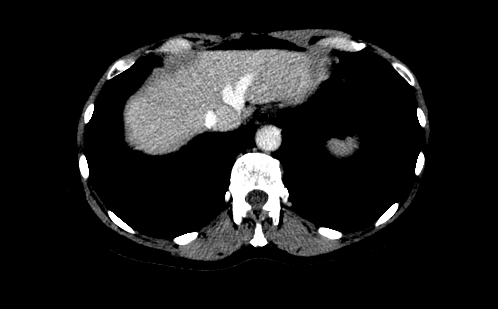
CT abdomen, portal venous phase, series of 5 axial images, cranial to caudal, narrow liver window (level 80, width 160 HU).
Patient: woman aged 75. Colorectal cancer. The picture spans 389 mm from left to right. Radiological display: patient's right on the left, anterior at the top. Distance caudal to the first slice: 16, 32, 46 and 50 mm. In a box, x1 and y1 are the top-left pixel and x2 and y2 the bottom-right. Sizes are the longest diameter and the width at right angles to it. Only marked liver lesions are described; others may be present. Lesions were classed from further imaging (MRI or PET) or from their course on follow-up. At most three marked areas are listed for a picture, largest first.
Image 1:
No liver lesion was outlined on this slice. Liver attenuation is about 100 HU.
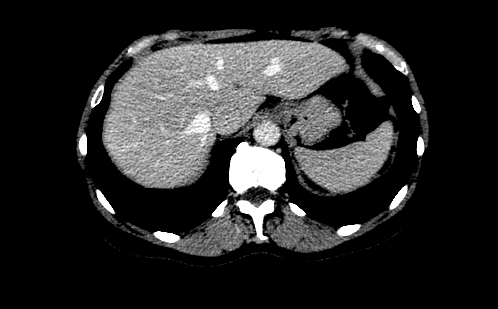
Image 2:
No focal lesion was marked in the liver shown. The liver measures about 100 HU.
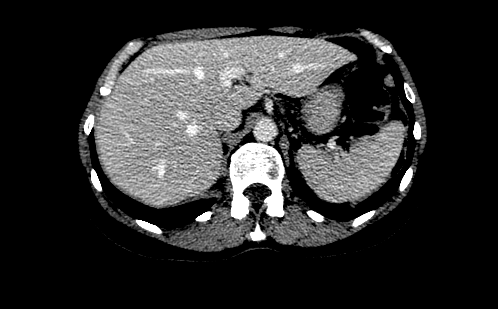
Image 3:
No liver lesion was outlined on this slice. Liver attenuation is about 100 HU.
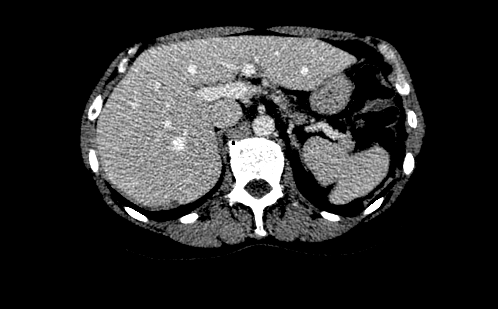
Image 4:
Hypoattenuating lesion in the right hepatic lobe, posteriorly, subcapsular, about 0.8 x 0.5 cm. It is too small to characterize. It lies within x1=168 y1=199 x2=178 y2=205.
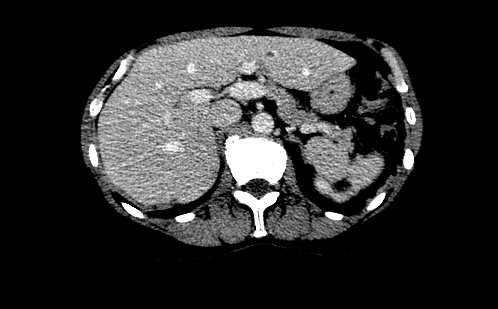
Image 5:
Two focal liver lesions are marked on this slice. (1) Hypoattenuating focal lesion, 0.7 x 0.4 cm, in the right liver lobe, posteriorly, subcapsular, within x1=170 y1=199 x2=178 y2=203. (2) 0.7 x 0.4 cm hypoattenuating lesion in the left hepatic lobe, within x1=266 y1=52 x2=274 y2=56. They are under 1 cm, too small to characterize on CT.
Conclusion: Two liver lesions are marked in the scan, one in each lobe.
Outcome: Both were classed as benign on MRI, PET or follow-up.